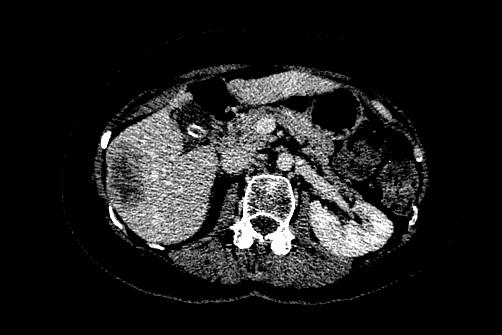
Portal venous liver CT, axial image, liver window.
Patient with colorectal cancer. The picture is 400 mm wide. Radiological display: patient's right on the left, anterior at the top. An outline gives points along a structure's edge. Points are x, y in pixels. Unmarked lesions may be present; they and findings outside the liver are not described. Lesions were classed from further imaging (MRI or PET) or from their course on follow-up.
FINDINGS: Heterogeneous mass lesion in the right lobe, about 52 x 30 mm. Its attenuation varies from about 40 to 85 HU, relative to about 105 HU in the background liver. Its edge follows 124,140 131,141 141,157 141,172 139,175 139,180 141,184 142,195 140,200 130,204 119,202 114,198 109,188 109,180 106,170 111,148 114,144.
Summary: Heterogeneous mass lesion in the right lobe, up to 52 mm here.
Outcome: On further imaging or long-term follow-up, it proved malignant.